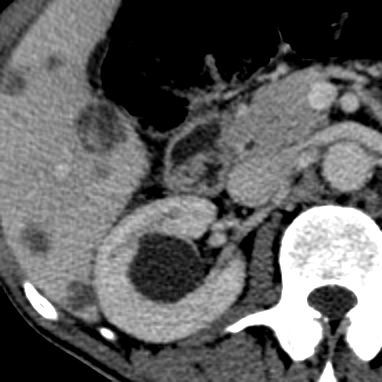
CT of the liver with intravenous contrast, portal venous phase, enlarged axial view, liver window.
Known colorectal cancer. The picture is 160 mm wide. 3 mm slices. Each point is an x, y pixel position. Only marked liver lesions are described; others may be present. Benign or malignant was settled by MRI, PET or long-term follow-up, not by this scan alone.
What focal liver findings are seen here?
This slice shows six marked areas in the liver. Areas 1 and 6 are parts of one outlined lesion. (1) 24 x 21 mm rounded heterogeneous lesion in the right hepatic lobe, at (101, 130). (2) Round hypoattenuating lesion, 13 x 11 mm, in the right hepatic lobe, at (15, 82). (3) 12 x 11 mm round hypoattenuating focal lesion in the right lobe, at (81, 296). (4) 11 x 10 mm round hypoattenuating lesion in the right hepatic lobe, at (39, 240). (5) Hypoattenuating lesion, 9 mm, in the right liver lobe, at (55, 63). (6) Hypoattenuating lesion, 8 x 5 mm, in the right liver lobe, at (100, 170).
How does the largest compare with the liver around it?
Area 1's attenuation varies from about 30 to 60 HU, relative to about 85 HU in the background liver.
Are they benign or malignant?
All of them proved malignant.